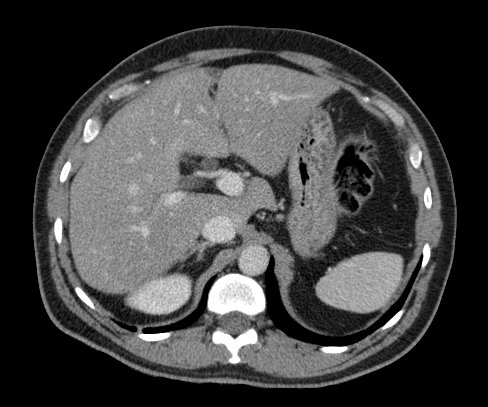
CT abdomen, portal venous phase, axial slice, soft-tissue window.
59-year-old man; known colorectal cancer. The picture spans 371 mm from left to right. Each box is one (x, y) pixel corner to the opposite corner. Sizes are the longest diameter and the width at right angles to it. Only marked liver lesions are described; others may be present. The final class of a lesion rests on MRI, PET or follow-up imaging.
FINDINGS: Oval markedly hypoattenuating lesion in the left liver lobe, subcapsular, about 1.2 x 0.7 cm. It has about 55 HU lower attenuation than the background liver (15 versus 70 HU). Location on the image: (206, 68) to (220, 77).
Summary: Oval markedly hypoattenuating lesion in the left liver lobe, 1.2 cm on this slice.
Outcome: It was classed as benign on MRI, PET or follow-up.